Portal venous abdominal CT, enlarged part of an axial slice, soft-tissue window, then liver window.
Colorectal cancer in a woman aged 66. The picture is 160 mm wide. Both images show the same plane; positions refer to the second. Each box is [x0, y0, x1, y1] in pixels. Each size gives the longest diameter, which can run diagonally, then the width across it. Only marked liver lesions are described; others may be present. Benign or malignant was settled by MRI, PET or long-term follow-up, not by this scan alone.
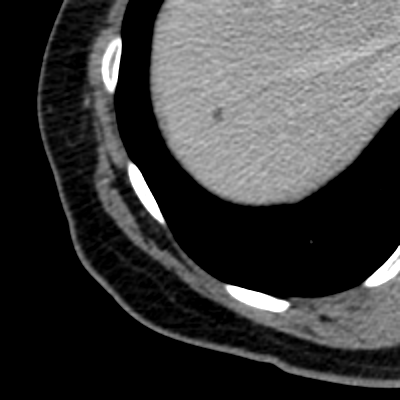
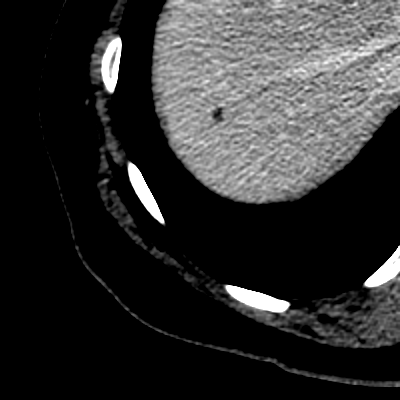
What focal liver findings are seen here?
There is a hypoattenuating lesion in the right lobe, near the dome, measuring about 0.7 cm.
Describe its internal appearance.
It is too small to characterize.
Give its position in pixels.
Location on the image: [212, 106, 225, 123].
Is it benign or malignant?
On further imaging or long-term follow-up, it proved benign.